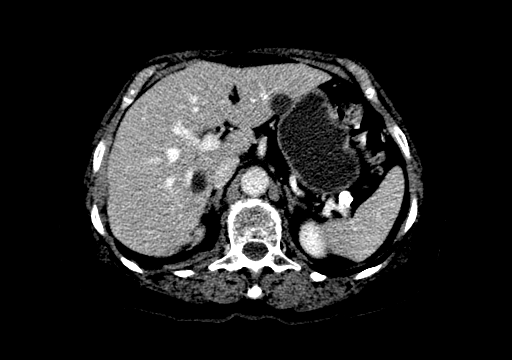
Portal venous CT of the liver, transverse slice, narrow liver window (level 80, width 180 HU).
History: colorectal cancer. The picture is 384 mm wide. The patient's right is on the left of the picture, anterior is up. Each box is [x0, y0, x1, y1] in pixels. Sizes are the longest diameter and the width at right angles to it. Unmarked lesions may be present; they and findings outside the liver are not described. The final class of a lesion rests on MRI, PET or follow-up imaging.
This slice shows two marked liver lesions. (1) 16 by 13 mm rounded markedly hypoattenuating lesion in the left hepatic lobe, within [271, 95, 291, 112]. (2) Oval markedly hypoattenuating focal lesion, 16 by 11 mm, about 10 HU, in the liver, within [192, 171, 205, 191]. Lesion 1 has about 75 HU lower attenuation than the background liver (20 versus 95 HU). Both were classed as benign.